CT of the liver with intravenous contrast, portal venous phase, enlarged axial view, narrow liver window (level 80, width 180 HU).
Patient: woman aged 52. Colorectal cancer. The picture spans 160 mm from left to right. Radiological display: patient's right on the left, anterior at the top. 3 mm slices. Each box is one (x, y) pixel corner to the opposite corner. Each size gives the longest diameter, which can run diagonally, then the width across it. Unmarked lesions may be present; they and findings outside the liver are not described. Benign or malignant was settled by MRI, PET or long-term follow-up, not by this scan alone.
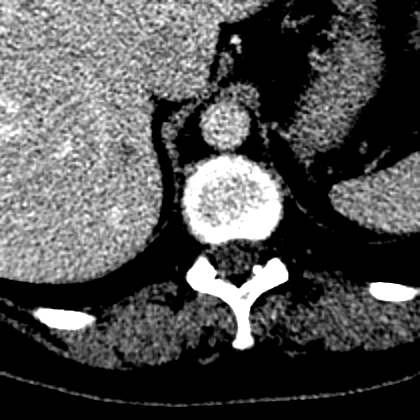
{"findings": "A hypoattenuating focal lesion is seen in the liver; it measures about 0.9 cm on this slice.", "appearance": "It is under 1 cm, too small to characterize on CT.", "position": "Its bounding box is (116, 144) to (139, 165).", "impression": "Hypoattenuating focal lesion in the liver, 0.9 cm on this slice.", "outcome": "MRI, PET or follow-up imaging showed it to be malignant."}